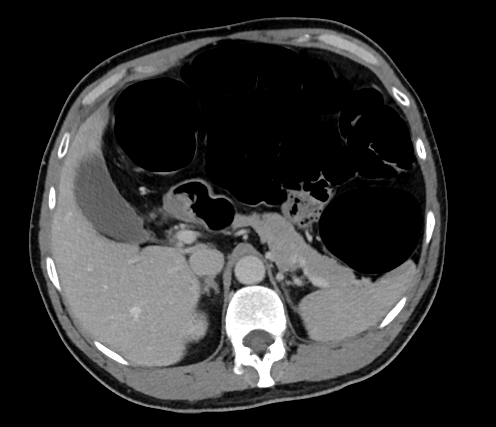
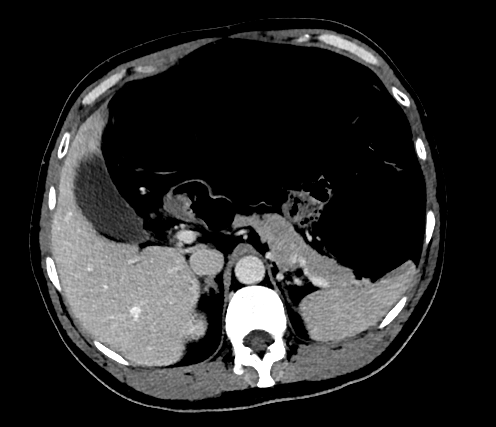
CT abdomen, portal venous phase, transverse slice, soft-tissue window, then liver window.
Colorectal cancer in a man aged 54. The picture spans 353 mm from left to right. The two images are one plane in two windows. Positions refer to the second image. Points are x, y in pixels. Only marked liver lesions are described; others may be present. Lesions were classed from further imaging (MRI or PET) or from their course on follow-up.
Description: No liver lesion was outlined on this slice. Liver attenuation is about 95 HU.